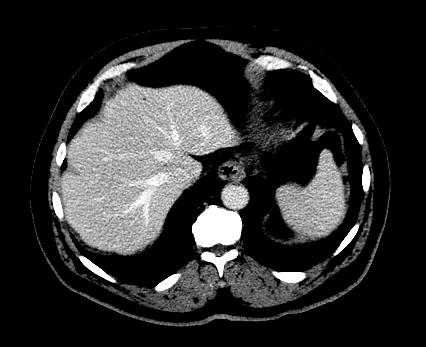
CT of the upper abdomen with intravenous contrast, portal venous phase, transverse slice through the superior part of the liver, narrow liver window (level 60, width 160 HU).
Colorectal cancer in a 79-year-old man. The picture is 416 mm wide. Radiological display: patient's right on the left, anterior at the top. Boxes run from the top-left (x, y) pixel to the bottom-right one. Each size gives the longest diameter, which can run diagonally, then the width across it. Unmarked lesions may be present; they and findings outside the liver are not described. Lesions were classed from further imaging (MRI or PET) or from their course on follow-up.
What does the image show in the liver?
There is a hypoattenuating focal lesion in the liver, measuring about 0.4 cm.
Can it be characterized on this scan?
It is under 1 cm, too small to characterize on CT.
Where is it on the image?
Its bounding box is (142, 97) to (145, 100).
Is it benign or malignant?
On further imaging or long-term follow-up, it proved benign.